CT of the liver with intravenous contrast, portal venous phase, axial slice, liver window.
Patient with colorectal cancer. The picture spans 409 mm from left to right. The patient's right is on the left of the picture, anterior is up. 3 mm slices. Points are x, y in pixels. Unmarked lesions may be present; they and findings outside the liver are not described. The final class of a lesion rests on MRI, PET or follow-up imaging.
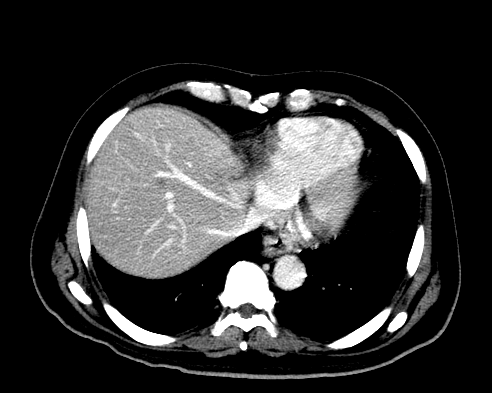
Liver: Rounded hypoattenuating focal lesion in the right lobe, about 11 by 9 mm. Its attenuation is about 55 HU; the background liver is about 75 HU. It lies at (159, 182).
Summary: Rounded hypoattenuating focal lesion in the right lobe, 11 mm on this slice.
Final classification: Malignant lesion.